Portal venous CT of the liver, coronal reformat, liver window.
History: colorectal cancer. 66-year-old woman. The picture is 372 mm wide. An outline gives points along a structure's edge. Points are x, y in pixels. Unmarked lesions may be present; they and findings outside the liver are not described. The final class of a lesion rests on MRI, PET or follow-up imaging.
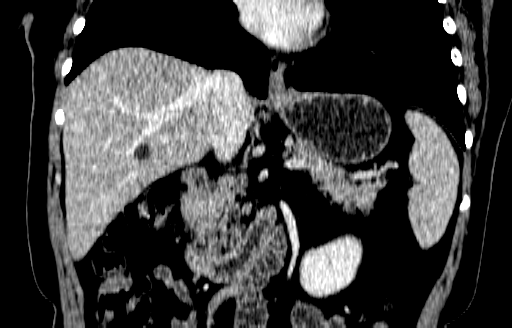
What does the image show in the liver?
This plane shows a markedly hypoattenuating lesion of about 16 by 12 mm in the right hepatic lobe.
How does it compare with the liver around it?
Its attenuation is about 10 HU; the background liver is about 90 HU. It is well circumscribed.
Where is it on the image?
Outline: (139, 143) (150, 144) (147, 146) (148, 151) (151, 152) (148, 153) (148, 159) (133, 159) (133, 151) (138, 148).
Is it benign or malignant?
Benign lesion.